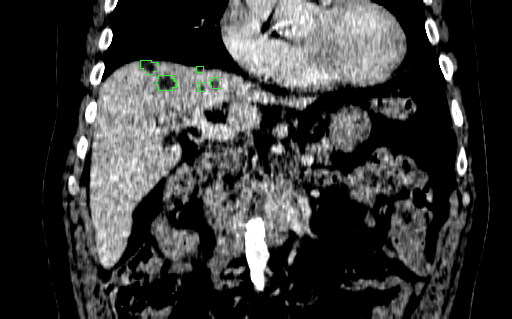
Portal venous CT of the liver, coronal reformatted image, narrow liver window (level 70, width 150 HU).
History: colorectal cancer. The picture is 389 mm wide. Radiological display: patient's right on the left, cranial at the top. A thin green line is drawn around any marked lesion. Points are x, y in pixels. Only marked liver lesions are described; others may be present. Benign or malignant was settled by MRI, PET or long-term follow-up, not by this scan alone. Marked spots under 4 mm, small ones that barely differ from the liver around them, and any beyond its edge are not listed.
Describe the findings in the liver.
This plane shows at least four marked liver lesions. (1) Markedly hypoattenuating lesion, 14 x 12 mm, in the right hepatic lobe, at (164, 82). (2) Markedly hypoattenuating lesion, 13 x 10 mm, in the right liver lobe, near the dome, subcapsular, at (149, 67). (3) Hypoattenuating lesion, 7 mm, in the liver, at (215, 84). (4) 5 mm hypoattenuating focal lesion in the liver, at (201, 85). Lesions 3 and 4 are under 1 cm, too small to characterize on CT.
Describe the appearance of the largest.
Lesion 1 measures about 15 HU relative to about 85 HU in the adjacent liver. Its margin is well defined.
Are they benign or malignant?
All of them proved benign.